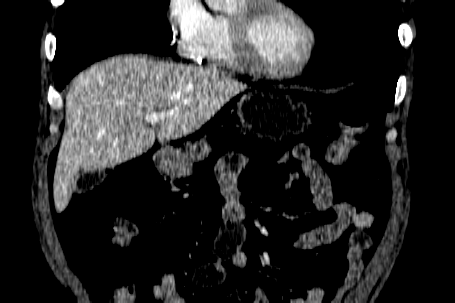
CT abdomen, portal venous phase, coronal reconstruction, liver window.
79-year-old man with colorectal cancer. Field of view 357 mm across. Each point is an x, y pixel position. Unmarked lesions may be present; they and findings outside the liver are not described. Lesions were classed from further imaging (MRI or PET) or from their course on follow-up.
No focal liver lesion is marked on this plane. The liver measures about 105 HU.